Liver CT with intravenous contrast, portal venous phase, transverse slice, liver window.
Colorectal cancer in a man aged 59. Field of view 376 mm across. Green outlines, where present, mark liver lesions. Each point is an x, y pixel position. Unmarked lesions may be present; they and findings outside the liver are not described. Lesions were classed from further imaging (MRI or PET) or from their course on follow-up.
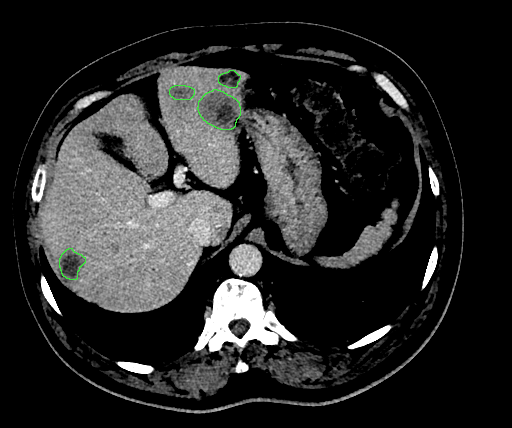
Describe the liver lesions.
Four marked liver lesions are seen on this slice.
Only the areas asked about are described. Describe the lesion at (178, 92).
Hypoattenuating lesion in the left lobe, about 18 by 10 mm. This is a slice through the superior margin of the lesion. It has about 20 HU lower attenuation than the background liver (55 versus 75 HU). It was classed as malignant.
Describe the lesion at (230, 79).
Ovoid hypoattenuating lesion in the left hepatic lobe, about 15 by 11 mm. It measures about 25 HU relative to about 75 HU in the background liver. It was classed as benign.
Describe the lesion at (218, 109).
Round heterogeneous mass lesion in the left lobe, about 32 by 28 mm. Its attenuation varies from about 30 to 55 HU, relative to about 75 HU in the background liver. It proved to be malignant.